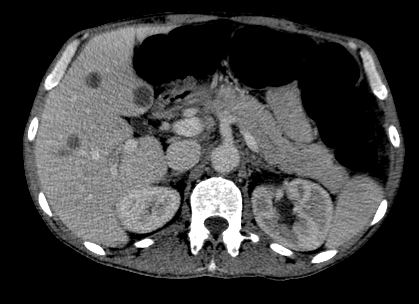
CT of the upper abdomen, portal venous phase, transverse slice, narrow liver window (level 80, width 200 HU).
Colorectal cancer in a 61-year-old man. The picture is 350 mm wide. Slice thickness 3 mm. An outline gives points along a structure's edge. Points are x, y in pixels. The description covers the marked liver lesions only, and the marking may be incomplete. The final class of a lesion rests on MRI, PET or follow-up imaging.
This slice shows four marked areas in the liver. Areas 3 and 4 join outside this slice. (1) 1.9 x 1.6 cm round hypoattenuating focal lesion in the liver, outline 139,87 144,87 151,91 151,103 149,106 144,108 139,107 134,102 134,91. (2) Hypoattenuating focal lesion, 1.4 x 1.4 cm, in the right hepatic lobe, outline 94,72 100,76 101,82 97,88 90,88 86,85 85,78 90,73. (3) Round hypoattenuating lesion, 1.2 x 1.2 cm, in the right hepatic lobe, outline 72,135 77,136 80,139 81,144 79,147 69,149 68,139. (4) Hypoattenuating lesion, 0.9 x 0.6 cm, in the right hepatic lobe, outline 61,149 66,149 68,151 68,154 60,155 59,151. Area 1's attenuation is about 30 HU; the adjacent liver is about 80 HU. On further imaging or long-term follow-up, all of them proved malignant.